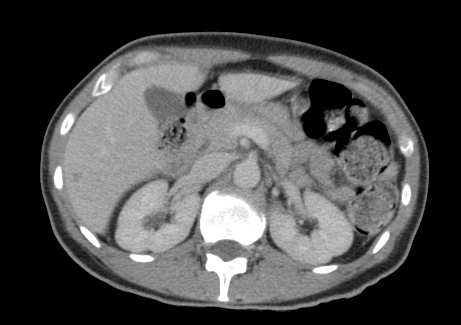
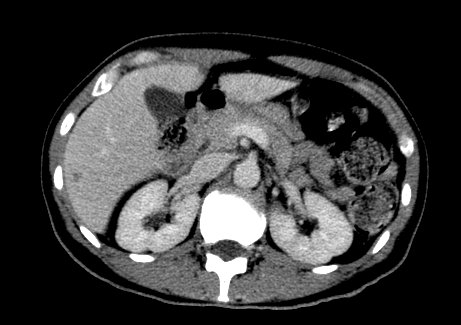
CT abdomen with intravenous contrast, portal venous phase, axial image, shown in an abdominal window and a narrow liver window.
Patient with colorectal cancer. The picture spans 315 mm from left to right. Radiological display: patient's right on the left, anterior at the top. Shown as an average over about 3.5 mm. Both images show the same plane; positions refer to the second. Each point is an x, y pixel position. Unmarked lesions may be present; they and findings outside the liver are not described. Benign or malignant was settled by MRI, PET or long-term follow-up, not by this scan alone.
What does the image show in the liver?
A hypoattenuating lesion is seen in the right hepatic lobe, inferiorly; it measures about 0.8 cm on this slice.
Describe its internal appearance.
It is too small to characterize on this CT alone.
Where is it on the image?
Location on the image: (76, 176).
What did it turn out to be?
It was classed as benign on MRI, PET or follow-up.